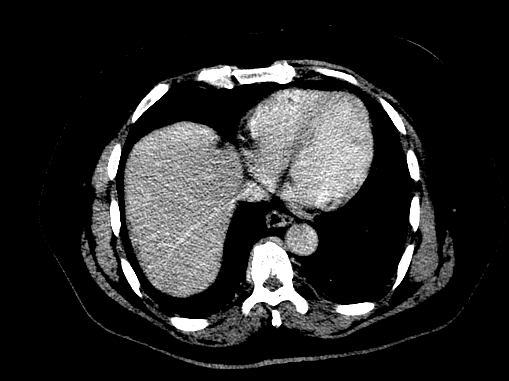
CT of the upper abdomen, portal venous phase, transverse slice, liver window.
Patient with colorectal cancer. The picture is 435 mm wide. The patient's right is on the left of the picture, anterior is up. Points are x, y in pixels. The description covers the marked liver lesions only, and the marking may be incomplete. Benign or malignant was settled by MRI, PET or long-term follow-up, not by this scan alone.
There is a hypoattenuating lesion in the liver, subcapsular, measuring about 10 by 9 mm. Position: (221, 144). It proved benign.